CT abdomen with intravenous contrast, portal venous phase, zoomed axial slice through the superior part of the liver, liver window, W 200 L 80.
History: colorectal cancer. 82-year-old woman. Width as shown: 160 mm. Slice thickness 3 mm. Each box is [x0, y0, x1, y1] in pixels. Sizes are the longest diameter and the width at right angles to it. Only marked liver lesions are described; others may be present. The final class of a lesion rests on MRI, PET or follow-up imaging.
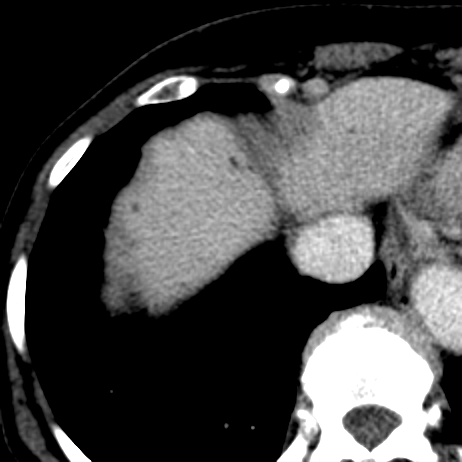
- Findings: This slice shows three marked liver lesions. (1) 0.5 x 0.2 cm hypoattenuating lesion in the liver, near the hepatic dome, within [228, 156, 239, 167]. (2) 0.3 cm hypoattenuating focal lesion in the left lobe, near the hepatic dome, within [348, 128, 355, 135]. (3) 0.3 cm hypoattenuating focal lesion in the right liver lobe, near the hepatic dome, within [132, 204, 137, 211].
- Appearance: They are under 1 cm, too small to characterize on CT.
- Impression: Three liver lesions in both lobes, the largest 0.5 cm on this slice. All are hypoattenuating to the liver.
- Outcome: MRI, PET or follow-up imaging showed all of them to be benign.